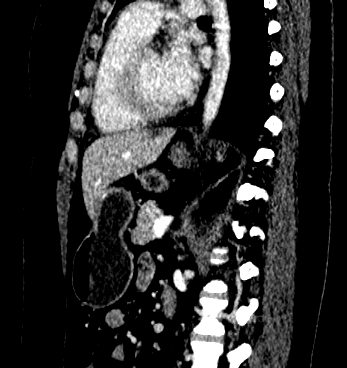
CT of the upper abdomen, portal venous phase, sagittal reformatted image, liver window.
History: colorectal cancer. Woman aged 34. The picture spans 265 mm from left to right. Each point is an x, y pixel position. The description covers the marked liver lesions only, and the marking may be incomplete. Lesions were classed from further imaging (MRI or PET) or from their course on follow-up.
This plane shows a hypoattenuating lesion of about 10 x 8 mm in the liver. Position: (155, 131). It was classed as benign.